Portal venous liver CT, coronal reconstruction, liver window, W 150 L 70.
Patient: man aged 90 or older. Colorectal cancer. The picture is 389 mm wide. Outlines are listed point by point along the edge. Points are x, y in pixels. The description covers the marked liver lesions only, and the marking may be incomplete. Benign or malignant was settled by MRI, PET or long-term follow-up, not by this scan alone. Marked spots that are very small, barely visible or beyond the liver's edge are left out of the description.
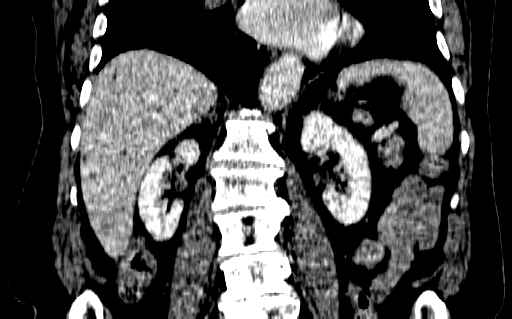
{"findings": "At least two marked liver lesions are seen on this plane. (1) 0.7 x 0.4 cm hypoattenuating lesion in the right hepatic lobe, subcapsular, outline 82,153 85,153 86,160 81,160. (2) Hypoattenuating lesion, 0.5 cm, in the right lobe, near the dome, outline 112,74 116,74 116,78 113,78.", "appearance": "They are too small to characterize on this CT alone.", "impression": "Multiple liver lesions in the right lobe, up to 0.7 cm here.", "outcome": "On further imaging or long-term follow-up, both proved benign."}